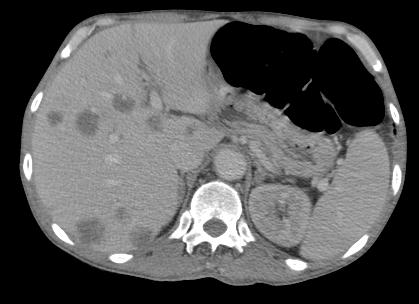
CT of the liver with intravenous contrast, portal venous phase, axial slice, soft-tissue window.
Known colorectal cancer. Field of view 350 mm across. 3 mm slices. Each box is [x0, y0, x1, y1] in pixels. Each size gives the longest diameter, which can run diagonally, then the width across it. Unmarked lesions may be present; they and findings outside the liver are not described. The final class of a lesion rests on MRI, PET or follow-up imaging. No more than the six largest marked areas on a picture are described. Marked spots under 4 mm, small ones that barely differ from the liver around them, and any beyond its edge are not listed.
This slice shows at least eight marked areas in the liver. Some of them join outside this slice. (1) 2.7 x 2.6 cm rounded heterogeneous lesion in the right lobe, within [76, 218, 106, 245]. (2) Hypoattenuating lesion, 2.2 x 2.0 cm, in the right lobe, within [76, 111, 99, 135]. (3) 2.0 x 1.5 cm hypoattenuating lesion in the right lobe, within [113, 94, 134, 113]. (4) Hypoattenuating lesion, 1.8 x 1.4 cm, in the right lobe, with the slice passing through its inferior margin, within [132, 229, 151, 247]. (5) 1.4 x 1.3 cm hypoattenuating lesion in the right lobe, within [47, 112, 62, 126]. (6) 1.4 x 1.2 cm hypoattenuating focal lesion in the liver, within [148, 115, 161, 130]. Area 1 measures mostly 25 to 50 HU, relative to about 85 HU in the background liver. On further imaging or long-term follow-up, all of them proved malignant.